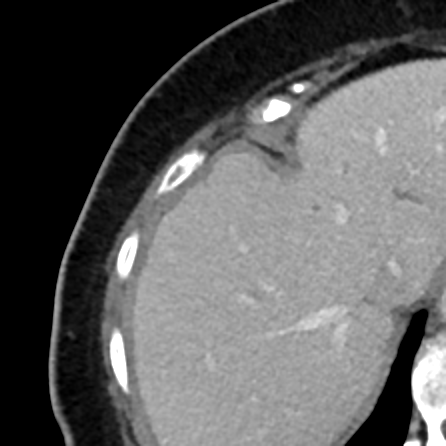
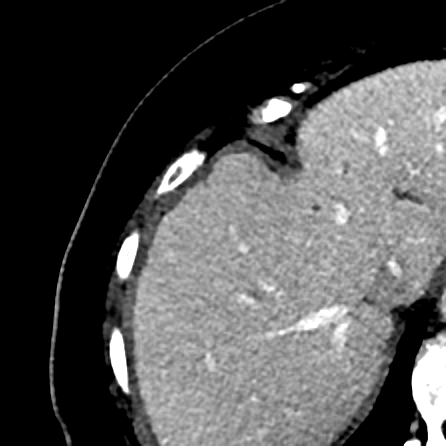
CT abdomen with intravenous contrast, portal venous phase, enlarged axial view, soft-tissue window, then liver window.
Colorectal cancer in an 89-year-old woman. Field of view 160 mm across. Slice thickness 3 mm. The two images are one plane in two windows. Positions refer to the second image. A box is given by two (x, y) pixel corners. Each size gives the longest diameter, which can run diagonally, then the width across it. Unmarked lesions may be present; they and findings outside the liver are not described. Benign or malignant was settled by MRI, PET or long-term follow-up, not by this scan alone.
Description: There is a hypoattenuating focal lesion in the liver, measuring about 4 mm. It is too small to characterize on this CT alone. Position: (310, 202)-(321, 213).
IMPRESSION: Hypoattenuating focal lesion in the liver, up to 4 mm here.
Outcome: MRI, PET or follow-up imaging showed it to be benign.